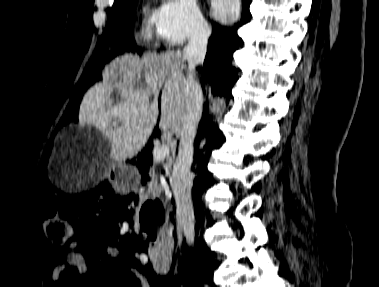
Portal venous CT of the liver, sagittal reformatted image, narrow liver window (level 70, width 160 HU).
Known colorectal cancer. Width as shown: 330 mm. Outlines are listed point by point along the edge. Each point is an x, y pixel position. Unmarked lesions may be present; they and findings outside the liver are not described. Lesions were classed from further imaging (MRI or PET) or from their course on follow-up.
Four marked areas are seen in the liver on this plane. Areas 2 and 3 join outside this plane. (1) 5.9 x 5.9 cm markedly hypoattenuating lesion in the left hepatic lobe, extending to the liver capsule, outline (68, 124) (88, 124) (106, 135) (108, 156) (110, 157) (108, 160) (110, 161) (105, 164) (107, 165) (105, 178) (100, 180) (98, 185) (94, 187) (57, 187) (51, 183) (47, 166) (50, 162) (50, 154) (54, 150) (54, 143) (57, 141) (56, 136). (2) 1.7 x 1.5 cm hypoattenuating lesion in the left liver lobe, about 60 HU, outline (140, 69) (145, 69) (144, 76) (145, 82) (143, 86) (133, 86) (133, 83) (130, 82) (130, 80) (127, 78) (131, 75) (131, 73) (135, 73) (136, 71) (139, 71). (3) Ovoid hypoattenuating lesion, 1.7 x 1.2 cm, about 45 HU, in the left lobe, outline (113, 87) (121, 87) (122, 94) (122, 100) (120, 100) (119, 102) (116, 102) (115, 105) (113, 105) (112, 101) (110, 100) (110, 92) (113, 89). (4) Hypoattenuating lesion, 0.7 x 0.4 cm, in the left lobe, outline (150, 94) (153, 94) (152, 100) (150, 100) (149, 98). Area 4 is under 1 cm, too small to characterize on CT. Area 1's attenuation is about 20 HU; the background liver is about 85 HU. All of them were classed as malignant.